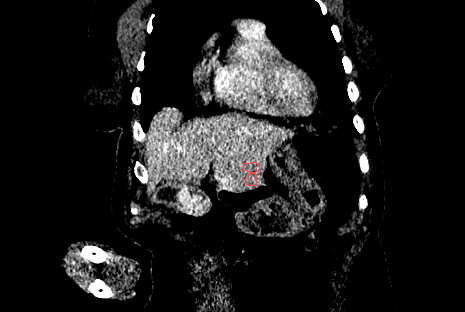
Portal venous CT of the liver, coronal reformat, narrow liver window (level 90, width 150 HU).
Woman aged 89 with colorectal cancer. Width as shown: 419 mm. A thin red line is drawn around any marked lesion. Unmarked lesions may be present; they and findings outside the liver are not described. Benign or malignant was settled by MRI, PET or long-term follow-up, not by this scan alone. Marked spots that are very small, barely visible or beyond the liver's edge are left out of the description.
- Findings: This plane shows an ovoid mildly hypoattenuating lesion of about 1.4 x 0.8 cm in the left hepatic lobe. This is a plane through the posterior margin of the lesion.
- Appearance: Its attenuation is about 85 HU; the background liver is about 95 HU.
- Impression: Ovoid mildly hypoattenuating lesion in the left hepatic lobe, 1.4 cm on this plane.
- Outcome: It was classed as malignant on MRI, PET or follow-up.